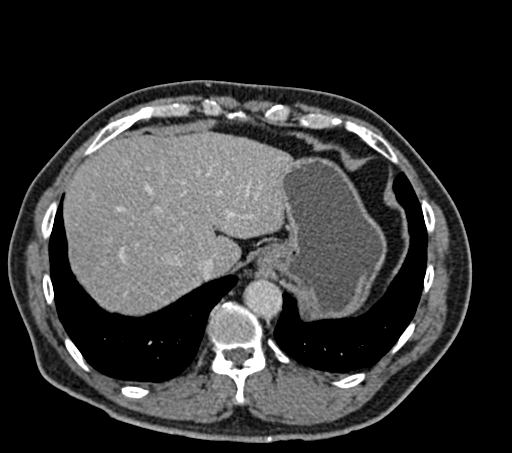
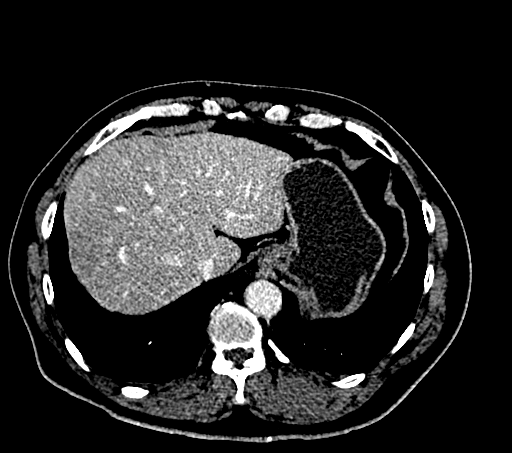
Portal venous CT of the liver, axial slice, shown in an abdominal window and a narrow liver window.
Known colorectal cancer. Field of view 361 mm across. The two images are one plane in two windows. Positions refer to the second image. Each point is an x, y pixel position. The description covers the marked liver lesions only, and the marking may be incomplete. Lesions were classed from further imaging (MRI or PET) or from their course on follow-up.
Findings: No liver lesion is outlined on this slice.